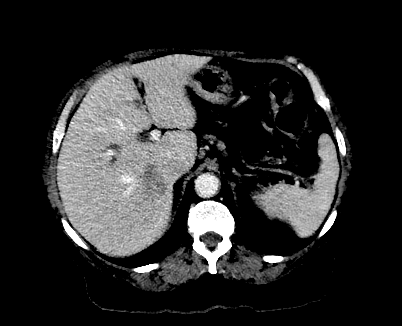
CT of the upper abdomen, portal venous phase, axial image, liver window, W 160 L 60.
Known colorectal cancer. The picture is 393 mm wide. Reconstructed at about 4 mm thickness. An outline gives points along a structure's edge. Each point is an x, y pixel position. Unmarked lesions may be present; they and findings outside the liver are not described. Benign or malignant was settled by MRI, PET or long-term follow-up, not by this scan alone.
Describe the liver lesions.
Hypoattenuating lesion in the liver, about 36 x 25 mm.
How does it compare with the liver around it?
Its attenuation is about 60 HU; the background liver is about 80 HU.
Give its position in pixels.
Its edge follows 148,164 156,165 157,169 161,173 165,182 168,183 168,188 169,189 165,195 161,196 148,195 145,193 143,189 143,179 141,177.
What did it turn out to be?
On further imaging or long-term follow-up, it proved benign.